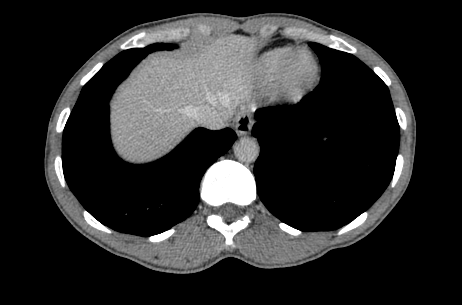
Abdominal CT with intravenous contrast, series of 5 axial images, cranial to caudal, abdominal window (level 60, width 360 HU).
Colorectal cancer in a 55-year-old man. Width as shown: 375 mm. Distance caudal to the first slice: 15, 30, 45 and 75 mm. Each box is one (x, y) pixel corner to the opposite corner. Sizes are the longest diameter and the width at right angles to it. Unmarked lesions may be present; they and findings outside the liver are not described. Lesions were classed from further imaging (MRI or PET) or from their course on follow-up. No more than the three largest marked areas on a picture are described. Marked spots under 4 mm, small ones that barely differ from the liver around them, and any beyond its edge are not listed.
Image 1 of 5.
No focal liver lesion is marked on this slice.
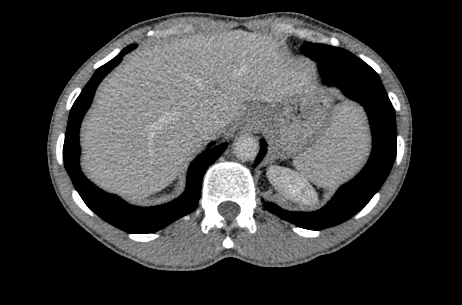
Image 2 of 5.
No liver lesion is outlined on this slice.
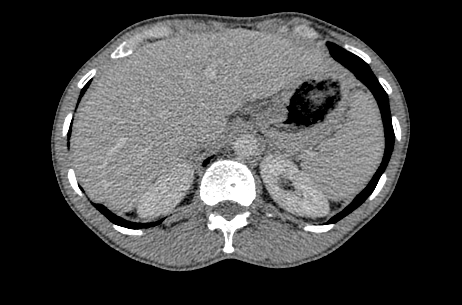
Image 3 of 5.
No liver lesion is outlined on this slice.
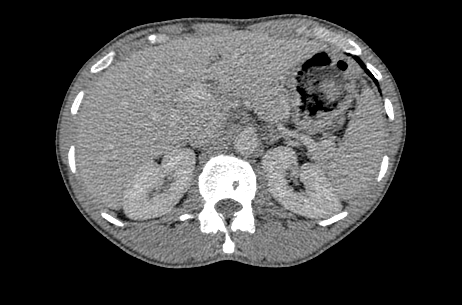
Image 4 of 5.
No liver lesion is outlined on this slice.
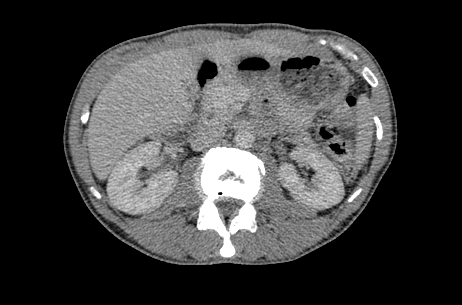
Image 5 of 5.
No liver lesion is outlined on this slice.
Summary: No focal liver lesion is marked in this scan.